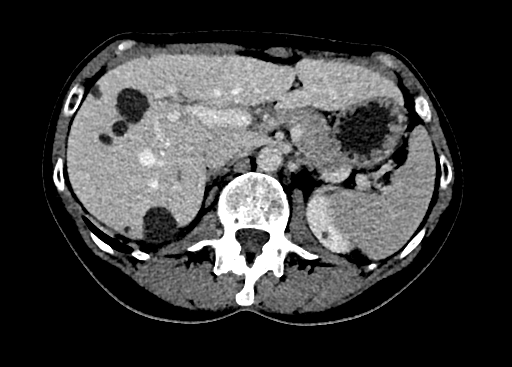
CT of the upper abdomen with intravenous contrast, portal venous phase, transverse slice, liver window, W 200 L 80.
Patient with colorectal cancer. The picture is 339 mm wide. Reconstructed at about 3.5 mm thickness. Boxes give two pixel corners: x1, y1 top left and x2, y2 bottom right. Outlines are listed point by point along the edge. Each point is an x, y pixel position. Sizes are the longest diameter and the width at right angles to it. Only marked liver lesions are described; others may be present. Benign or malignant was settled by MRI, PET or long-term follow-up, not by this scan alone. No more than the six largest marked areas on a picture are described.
Liver: Seven marked areas are seen in the liver on this slice. Areas 1 and 3 join outside this slice. (1) 35 x 24 mm markedly hypoattenuating lesion in the right hepatic lobe, outline 128,85 134,89 140,90 147,96 149,109 144,114 142,119 135,124 129,123 127,132 118,136 114,135 112,130 114,123 120,118 118,110 114,105 116,103 117,94. (2) Rounded markedly hypoattenuating focal lesion, 23 x 21 mm, in the right lobe, posteriorly, subcapsular, outline 152,207 165,207 172,213 176,222 176,227 173,232 165,237 162,237 160,240 151,240 146,237 144,233 144,217 146,212. (3) 10 x 7 mm markedly hypoattenuating lesion in the right liver lobe, outline 100,134 112,136 112,143 110,145 103,144 99,140. (4) 10 x 8 mm hypoattenuating lesion in the right liver lobe, anteriorly, subcapsular, outline 95,85 97,85 102,92 102,97 97,98 91,94 90,91. (5) 6 mm hypoattenuating focal lesion in the right liver lobe, posteriorly, outline 127,225 131,227 131,231 128,233 123,231 123,227. (6) Hypoattenuating lesion, 8 x 4 mm, in the right liver lobe, within x1=177 y1=171 x2=182 y2=183. Areas 5 and 6 are too small to characterize on this CT alone. Area 1 has about 100 HU lower attenuation than the background liver (10 versus 110 HU). It is well circumscribed.
Impression: Multiple liver lesions, up to 35 mm here. All are hypoattenuating to the liver.
Outcome: MRI, PET or follow-up imaging showed all of them to be benign.